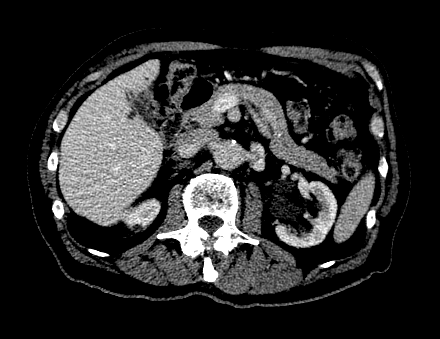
Abdominal CT, portal venous phase, axial slice, liver window, W 180 L 120.
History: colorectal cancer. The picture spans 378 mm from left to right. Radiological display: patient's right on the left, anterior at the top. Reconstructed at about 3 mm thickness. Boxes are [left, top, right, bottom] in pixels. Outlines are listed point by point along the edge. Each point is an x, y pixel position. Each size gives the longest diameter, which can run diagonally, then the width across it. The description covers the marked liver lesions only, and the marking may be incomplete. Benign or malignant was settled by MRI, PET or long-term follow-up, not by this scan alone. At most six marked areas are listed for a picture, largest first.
- Findings: This slice shows two marked liver lesions. (1) Hypoattenuating lesion, 5 mm, in the right lobe, with the slice passing through its superior margin, within [129, 115, 134, 119]. (2) Hypoattenuating lesion, 4 mm, in the liver, outline 146,77 148,77 148,80 146,81 144,79. Lesion 2 is under 1 cm, too small to characterize on CT.
- Impression: Two liver lesions, the larger 5 mm on this slice.
- Outcome: Both were benign.